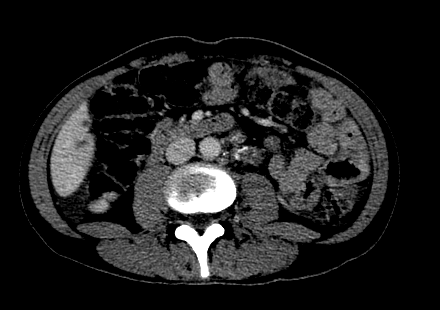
Portal venous liver CT, axial slice, liver window.
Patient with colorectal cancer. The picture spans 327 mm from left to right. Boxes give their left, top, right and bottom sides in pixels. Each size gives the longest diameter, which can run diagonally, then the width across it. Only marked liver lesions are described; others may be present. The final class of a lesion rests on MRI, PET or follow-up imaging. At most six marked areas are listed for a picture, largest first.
Liver: Two marked liver lesions are seen on this slice. (1) Hypoattenuating lesion, 8 by 6 mm, in the right lobe, within left=77, top=139, right=86, bottom=146. (2) 6 mm hypoattenuating lesion in the right liver lobe, within left=83, top=120, right=90, bottom=126. Lesion 2 is under 1 cm, too small to characterize on CT.
Conclusion: Two liver lesions in the right lobe, the larger 8 mm on this slice.
Result of further work-up: Both were malignant.